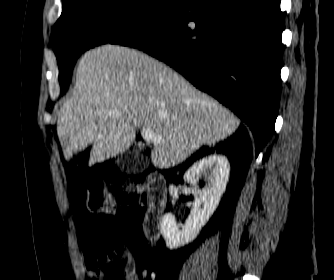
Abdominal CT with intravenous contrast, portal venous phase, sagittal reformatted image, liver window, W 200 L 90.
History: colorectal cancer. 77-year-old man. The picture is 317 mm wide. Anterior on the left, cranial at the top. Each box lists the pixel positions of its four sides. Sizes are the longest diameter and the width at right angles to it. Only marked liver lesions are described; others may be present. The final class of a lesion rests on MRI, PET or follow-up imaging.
- Findings: Hypoattenuating lesion in the liver, subcapsular, about 11 x 9 mm.
- Appearance: It has about 20 HU lower attenuation than the background liver (80 versus 100 HU).
- Position: It lies within left=60, top=135, right=69, bottom=144.
- Impression: Hypoattenuating lesion of 11 mm in the liver.
- Outcome: MRI, PET or follow-up imaging showed it to be benign.